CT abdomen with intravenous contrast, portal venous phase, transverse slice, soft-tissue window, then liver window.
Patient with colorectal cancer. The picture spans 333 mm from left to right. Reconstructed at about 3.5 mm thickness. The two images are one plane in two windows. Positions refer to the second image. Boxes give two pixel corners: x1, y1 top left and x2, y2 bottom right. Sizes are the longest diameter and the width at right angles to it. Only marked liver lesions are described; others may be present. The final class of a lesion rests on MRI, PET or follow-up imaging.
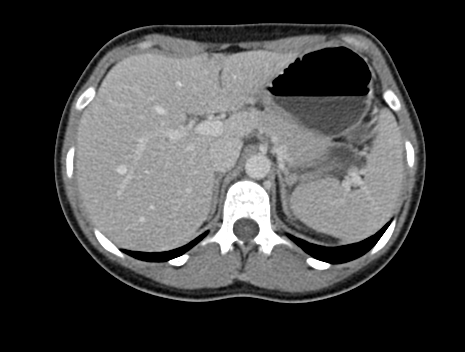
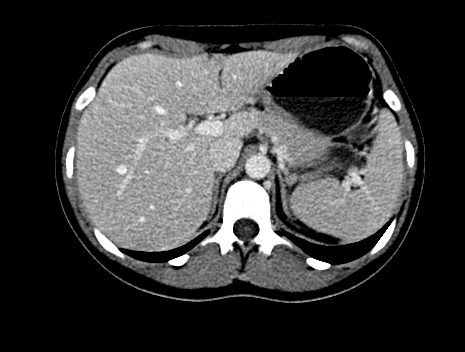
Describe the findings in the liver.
There is a hypoattenuating lesion in the left hepatic lobe, measuring about 0.6 x 0.4 cm.
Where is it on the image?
It lies within x1=207 y1=53 x2=212 y2=60.
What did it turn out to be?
Benign.